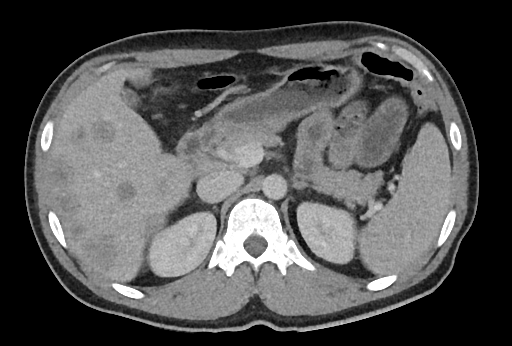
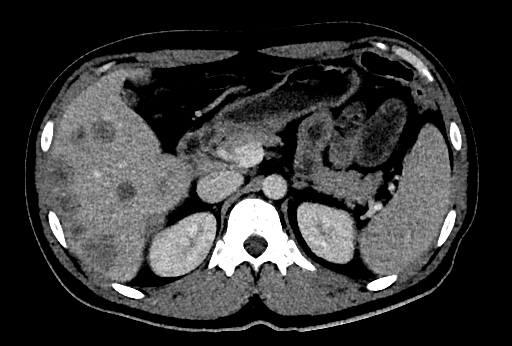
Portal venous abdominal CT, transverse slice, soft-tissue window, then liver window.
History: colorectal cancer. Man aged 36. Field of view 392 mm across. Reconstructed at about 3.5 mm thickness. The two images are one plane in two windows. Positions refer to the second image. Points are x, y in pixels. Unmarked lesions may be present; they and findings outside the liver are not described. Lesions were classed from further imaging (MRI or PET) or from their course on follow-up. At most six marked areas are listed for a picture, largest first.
This slice shows seven marked areas in the liver. Some of them are parts of one outlined lesion. (1) Hypoattenuating mass lesion, 96 by 32 mm, in the right lobe, at (101, 251). (2) 20 by 18 mm round hypoattenuating focal lesion in the right lobe, about 55 HU, at (103, 132). (3) Hypoattenuating lesion, 13 by 11 mm, about 40 HU, in the right hepatic lobe, at (126, 192). (4) 13 by 11 mm hypoattenuating lesion in the right liver lobe, about 50 HU, at (81, 134). (5) Ovoid hypoattenuating lesion, 13 by 10 mm, about 60 HU, in the right lobe, posteriorly, with the slice passing through its inferior margin, at (153, 225). (6) Hypoattenuating focal lesion, 12 by 7 mm, about 65 HU, in the right lobe, with the slice passing through its inferior margin, at (163, 187). Area 1 measures about 60 HU relative to about 80 HU in the background liver. All of them proved malignant.